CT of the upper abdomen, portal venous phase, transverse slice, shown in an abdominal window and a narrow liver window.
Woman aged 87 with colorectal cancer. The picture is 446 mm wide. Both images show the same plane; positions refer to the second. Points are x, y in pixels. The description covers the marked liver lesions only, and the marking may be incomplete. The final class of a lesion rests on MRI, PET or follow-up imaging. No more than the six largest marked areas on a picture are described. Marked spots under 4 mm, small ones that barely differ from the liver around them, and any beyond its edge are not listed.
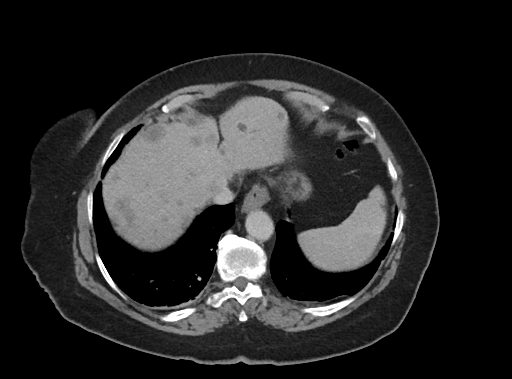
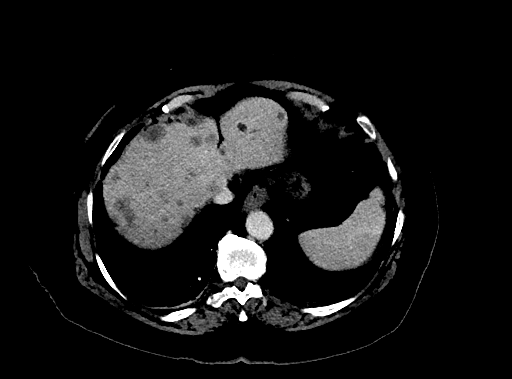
This slice shows at least six marked liver lesions. (1) Hypoattenuating mass lesion, 3.3 x 2.1 cm, in the right hepatic lobe, at (129, 226). (2) 2.0 x 1.5 cm ovoid hypoattenuating lesion in the liver, about 35 HU, at (154, 133). (3) Round hypoattenuating lesion, 1.1 x 1.0 cm, about 50 HU, in the liver, at (196, 141). (4) 0.8 x 0.6 cm hypoattenuating focal lesion in the right liver lobe, subcapsular, with the slice passing through its superior margin, at (184, 227). (5) 0.6 cm hypoattenuating lesion in the left lobe, at (242, 127). (6) Hypoattenuating focal lesion, 0.6 cm, in the left lobe, at (222, 151). Lesion 6 is too small to characterize on this CT alone. Lesion 1 has about 25 HU lower attenuation than the background liver (45 versus 70 HU). Malignant: lesions 1, 2, 3, 4 and 6. Benign: lesion 5.